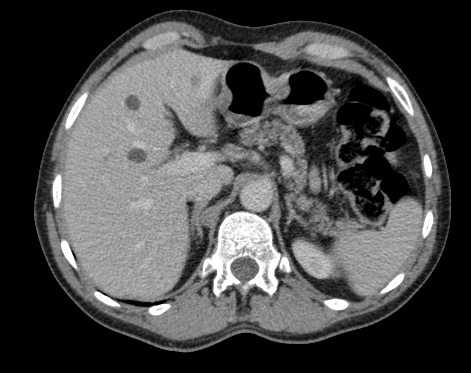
Portal venous abdominal CT, three planes through one lesion, soft-tissue window, W 400 L 50.
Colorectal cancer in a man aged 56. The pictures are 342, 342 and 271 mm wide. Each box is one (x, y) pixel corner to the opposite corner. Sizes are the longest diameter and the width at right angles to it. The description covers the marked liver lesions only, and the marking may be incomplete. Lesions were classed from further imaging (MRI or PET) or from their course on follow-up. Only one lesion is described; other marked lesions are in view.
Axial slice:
There is a round markedly hypoattenuating focal lesion in the right hepatic lobe, anteriorly, measuring about 1.2 x 1.1 cm. Its attenuation is about 10 HU; the background liver is about 105 HU. It is well defined. Position: (125, 95) to (140, 110).
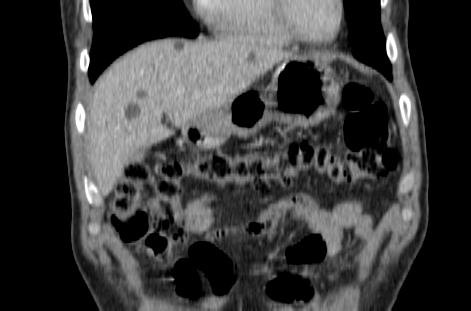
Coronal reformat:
1.3 x 1.2 cm. Its bounding box is (125, 102) to (140, 120).
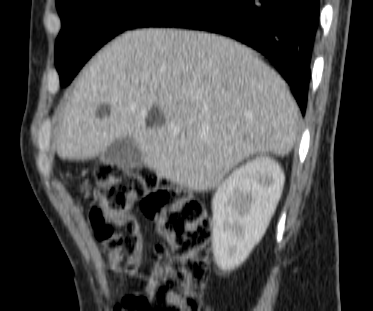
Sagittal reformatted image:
1.4 x 1.1 cm. Its bounding box is (96, 102) to (110, 117).
IMPRESSION: Across all its slices, the lesion extends 1.2 cm transverse, 1.2 cm anteroposterior and 1.4 cm craniocaudal, with a volume of about 0.94 mL.
Final class: Benign.